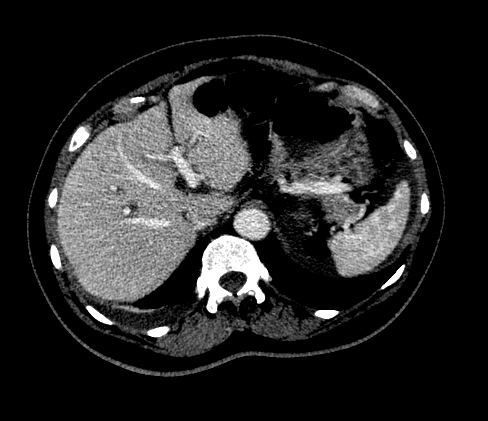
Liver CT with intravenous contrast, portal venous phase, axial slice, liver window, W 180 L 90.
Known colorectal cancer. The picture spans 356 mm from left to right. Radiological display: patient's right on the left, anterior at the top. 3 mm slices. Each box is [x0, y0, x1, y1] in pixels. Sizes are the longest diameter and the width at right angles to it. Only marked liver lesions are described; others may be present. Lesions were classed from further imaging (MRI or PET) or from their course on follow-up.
{"findings": "There is a markedly hypoattenuating focal lesion in the liver, measuring about 1.0 x 0.8 cm.", "appearance": "It has about 100 HU lower attenuation than the background liver (5 versus 105 HU). It is well circumscribed.", "position": "It lies within [175, 177, 186, 189].", "impression": "Markedly hypoattenuating focal lesion in the liver, up to 1.0 cm here.", "outcome": "Benign."}